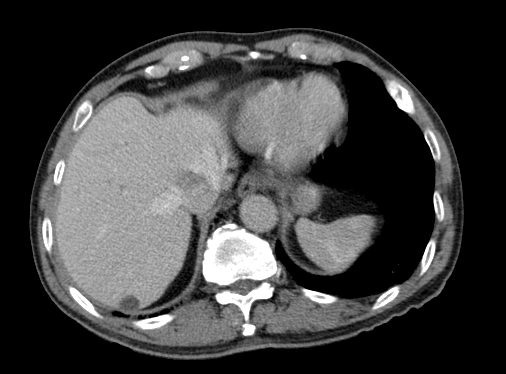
CT abdomen with intravenous contrast, portal venous phase, axial slice, abdominal window (level 60, width 360 HU).
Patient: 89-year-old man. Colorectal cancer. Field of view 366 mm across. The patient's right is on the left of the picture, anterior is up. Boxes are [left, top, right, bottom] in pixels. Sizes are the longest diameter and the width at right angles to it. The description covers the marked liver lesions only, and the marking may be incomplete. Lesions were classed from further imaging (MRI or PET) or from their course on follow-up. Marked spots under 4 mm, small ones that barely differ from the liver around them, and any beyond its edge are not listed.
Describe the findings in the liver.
A markedly hypoattenuating focal lesion is seen in the right lobe, posteriorly, subcapsular; it measures about 17 by 12 mm on this slice.
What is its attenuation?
It has about 90 HU lower attenuation than the adjacent liver (10 versus 100 HU). It is well defined.
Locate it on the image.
Position: [119, 295, 140, 312].
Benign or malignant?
It was classed as benign on MRI, PET or follow-up.